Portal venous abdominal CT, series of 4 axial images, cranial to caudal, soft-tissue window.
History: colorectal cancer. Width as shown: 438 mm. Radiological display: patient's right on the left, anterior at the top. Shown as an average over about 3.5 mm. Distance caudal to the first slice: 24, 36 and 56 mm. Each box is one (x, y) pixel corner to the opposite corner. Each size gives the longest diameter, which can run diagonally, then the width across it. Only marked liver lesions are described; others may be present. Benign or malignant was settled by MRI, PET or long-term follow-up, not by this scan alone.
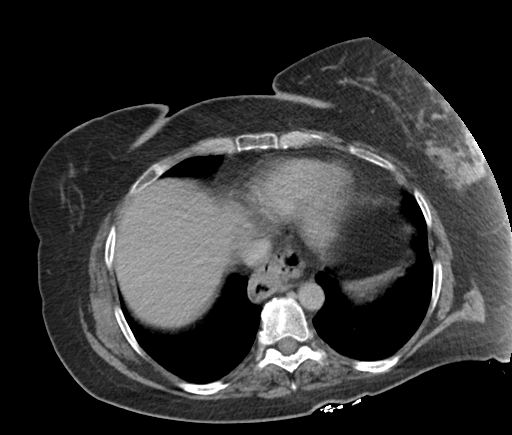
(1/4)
No liver lesion was outlined on this slice. The liver measures about 80 HU.
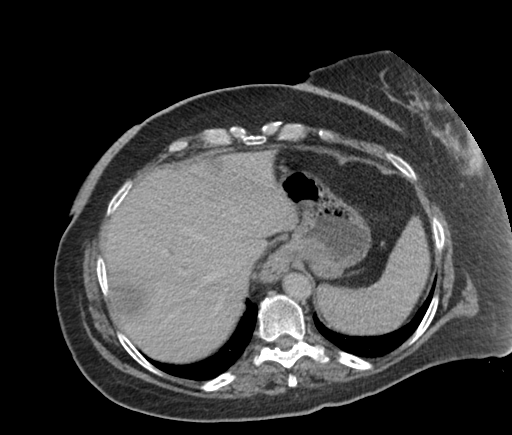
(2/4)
Two focal liver lesions are marked on this slice. (1) Rounded heterogeneous mass lesion, 4.0 x 3.9 cm, in the right lobe, within (111, 280) to (154, 321). (2) 1.4 x 1.3 cm rounded hypoattenuating lesion in the liver, about 55 HU, within (210, 159) to (224, 174). Lesion 1 measures mostly 40 to 65 HU, relative to about 85 HU in the background liver. Both were classed as benign on MRI, PET or follow-up.
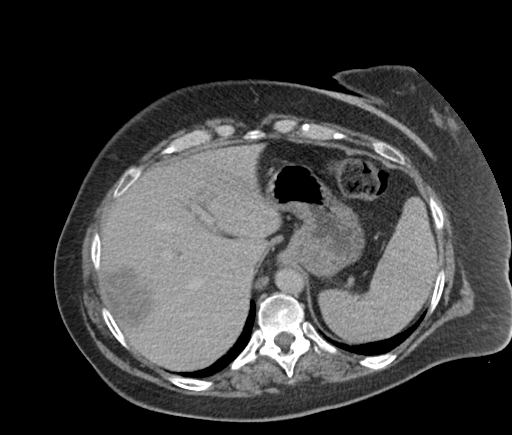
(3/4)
Hypoattenuating lesion in the right lobe, about 5.6 x 4.3 cm. It measures about 50 HU relative to about 85 HU in the background liver. Location on the image: (103, 267) to (155, 328). It was classed as benign.
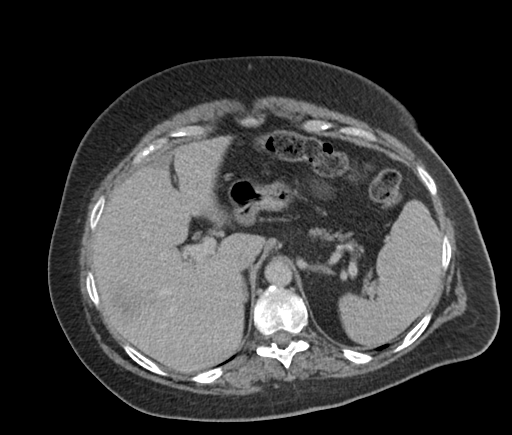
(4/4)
Two focal liver lesions are marked on this slice. (1) Hypoattenuating lesion, 2.4 x 1.4 cm, in the right lobe, with the slice passing through its inferior margin, within (114, 294) to (138, 314). (2) 2.2 x 1.2 cm hypoattenuating focal lesion in the liver, about 50 HU, within (151, 152) to (172, 168). Lesion 1's attenuation is about 55 HU; the background liver is about 80 HU. Lesion 2 was malignant; lesion 1 was benign.
Impression: Three liver lesions are marked in the scan. Over all slices, the largest is 4.5 x 5.3 x 4.9 cm in extent (transverse x anteroposterior x craniocaudal), about 53 mL.
Outcome: One proved malignant and two benign.